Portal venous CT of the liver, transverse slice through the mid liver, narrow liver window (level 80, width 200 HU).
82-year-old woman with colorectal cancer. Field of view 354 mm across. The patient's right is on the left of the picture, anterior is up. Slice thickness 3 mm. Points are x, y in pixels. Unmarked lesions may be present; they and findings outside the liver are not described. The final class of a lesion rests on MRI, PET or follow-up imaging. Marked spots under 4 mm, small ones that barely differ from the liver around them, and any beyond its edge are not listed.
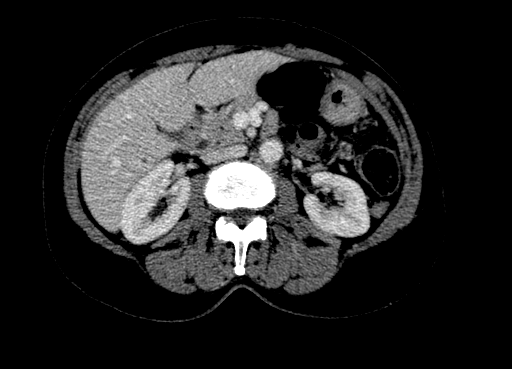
FINDINGS: There is a hypoattenuating lesion in the right liver lobe, measuring about 8 x 5 mm. It is too small to characterize on this CT alone. Position: (144, 160).
Summary: Hypoattenuating lesion of 8 mm in the right liver lobe.
Outcome: MRI, PET or follow-up imaging showed it to be benign.